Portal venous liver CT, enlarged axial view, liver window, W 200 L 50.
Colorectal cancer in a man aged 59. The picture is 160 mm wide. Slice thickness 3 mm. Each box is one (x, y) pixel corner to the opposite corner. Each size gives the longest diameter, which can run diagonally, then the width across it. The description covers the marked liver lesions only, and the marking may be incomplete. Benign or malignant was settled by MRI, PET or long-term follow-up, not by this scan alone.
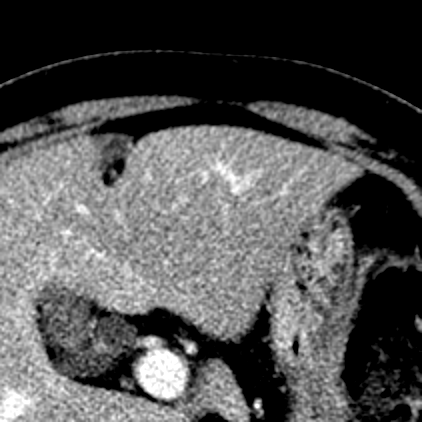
Findings: There is an oval markedly hypoattenuating lesion in the left hepatic lobe, subcapsular, measuring about 13 x 10 mm. Its attenuation is about 10 HU; the background liver is about 70 HU. Position: (96, 136) to (129, 159).
Conclusion: Oval markedly hypoattenuating lesion of 13 mm in the left hepatic lobe.
Outcome: MRI, PET or follow-up imaging showed it to be benign.